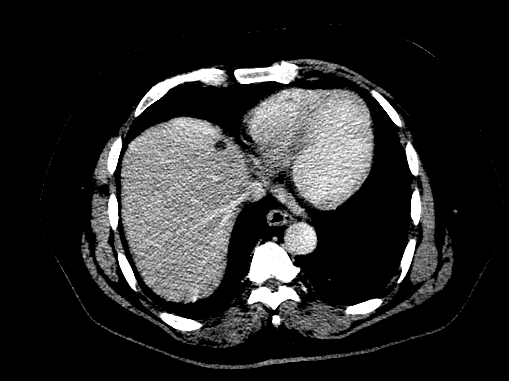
Portal venous liver CT, axial, coronal and sagittal views through a lesion, narrow liver window (level 60, width 150 HU).
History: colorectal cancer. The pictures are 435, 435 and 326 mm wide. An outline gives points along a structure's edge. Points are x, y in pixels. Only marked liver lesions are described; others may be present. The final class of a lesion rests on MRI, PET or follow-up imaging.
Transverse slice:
A markedly hypoattenuating lesion is seen in the liver; it measures about 1.2 x 1.1 cm on this slice. It measures about 5 HU relative to about 75 HU in the background liver. Its margin is well defined. Outline: (218, 139) (225, 139) (224, 140) (226, 147) (222, 151) (217, 152) (212, 144) (214, 144).
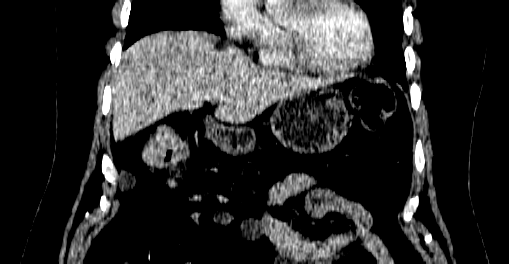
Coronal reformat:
1.1 x 1.0 cm. Outline: (219, 40) (223, 40) (226, 43) (225, 44) (226, 47) (224, 50) (215, 50) (215, 44).
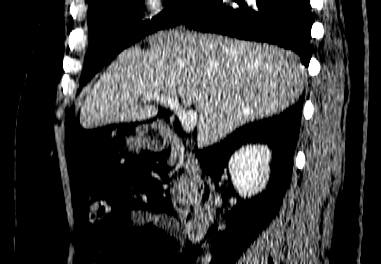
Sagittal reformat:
1.1 x 1.0 cm. Outline: (143, 40) (148, 40) (150, 42) (149, 50) (142, 50) (141, 48) (139, 48) (139, 42) (142, 42).
Impression: Over all slices, the lesion is 1.3 x 1.3 x 1.0 cm in extent (transverse x anteroposterior x craniocaudal), about 0.62 mL.
Final class: It proved benign.